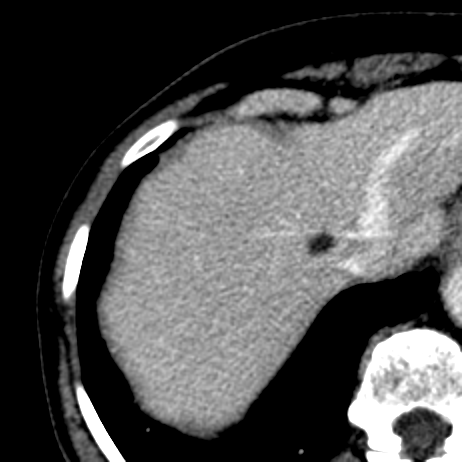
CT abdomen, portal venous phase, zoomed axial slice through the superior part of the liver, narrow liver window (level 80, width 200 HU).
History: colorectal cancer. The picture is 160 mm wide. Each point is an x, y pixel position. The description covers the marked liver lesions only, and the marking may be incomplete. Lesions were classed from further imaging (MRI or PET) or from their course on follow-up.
Findings: A hypoattenuating focal lesion is seen in the liver; it measures about 10 x 7 mm on this slice. Position: (323, 243).
Conclusion: Hypoattenuating focal lesion in the liver, 10 mm on this slice.
Final classification: Benign lesion.